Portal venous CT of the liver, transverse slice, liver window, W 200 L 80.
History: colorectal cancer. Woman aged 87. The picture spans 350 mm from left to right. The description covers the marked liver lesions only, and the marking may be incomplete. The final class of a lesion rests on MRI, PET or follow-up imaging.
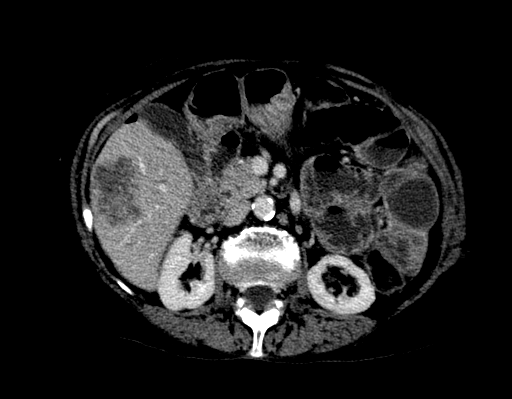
Findings: Heterogeneous mass in the right lobe, about 4.8 x 3.8 cm. Its attenuation varies from about 35 to 65 HU, relative to about 95 HU in the background liver.
Summary: Heterogeneous mass in the right lobe, up to 4.8 cm here.
Final classification: Malignant lesion.